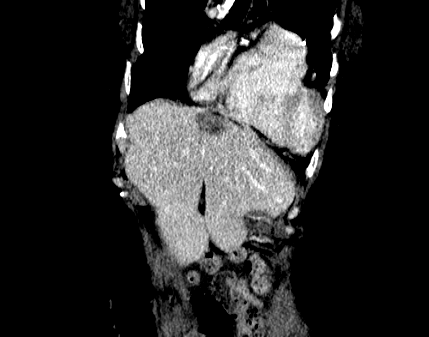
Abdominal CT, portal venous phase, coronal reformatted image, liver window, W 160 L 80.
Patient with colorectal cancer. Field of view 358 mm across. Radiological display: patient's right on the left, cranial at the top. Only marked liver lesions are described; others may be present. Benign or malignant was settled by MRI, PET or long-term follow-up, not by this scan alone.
This plane shows an oval hypoattenuating lesion of about 2.9 x 2.2 cm in the left hepatic lobe. It measures about 65 HU relative to about 105 HU in the background liver. It was classed as malignant on MRI, PET or follow-up.